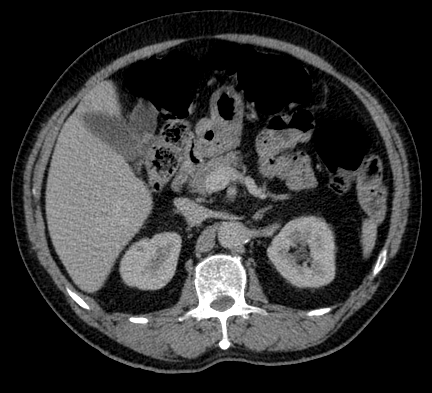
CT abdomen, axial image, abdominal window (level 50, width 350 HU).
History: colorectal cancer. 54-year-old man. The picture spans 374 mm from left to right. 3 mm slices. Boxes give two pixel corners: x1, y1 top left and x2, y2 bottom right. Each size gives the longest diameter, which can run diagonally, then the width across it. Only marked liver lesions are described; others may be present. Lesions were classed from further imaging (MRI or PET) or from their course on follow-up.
Findings: No focal lesion was marked in the liver shown.